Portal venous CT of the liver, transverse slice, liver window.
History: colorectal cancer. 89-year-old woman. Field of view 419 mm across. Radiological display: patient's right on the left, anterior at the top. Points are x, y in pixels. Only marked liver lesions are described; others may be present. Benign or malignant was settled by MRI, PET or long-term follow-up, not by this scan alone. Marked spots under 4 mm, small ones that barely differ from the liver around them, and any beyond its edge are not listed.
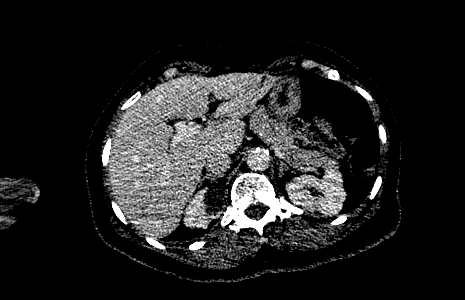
FINDINGS: There is a hypoattenuating lesion in the right lobe, measuring about 8 mm. It lies at (143, 207).
IMPRESSION: Hypoattenuating lesion of 8 mm in the right lobe.
Final classification: Benign lesion.